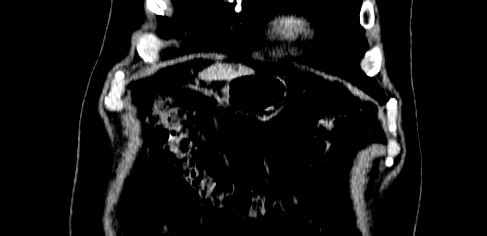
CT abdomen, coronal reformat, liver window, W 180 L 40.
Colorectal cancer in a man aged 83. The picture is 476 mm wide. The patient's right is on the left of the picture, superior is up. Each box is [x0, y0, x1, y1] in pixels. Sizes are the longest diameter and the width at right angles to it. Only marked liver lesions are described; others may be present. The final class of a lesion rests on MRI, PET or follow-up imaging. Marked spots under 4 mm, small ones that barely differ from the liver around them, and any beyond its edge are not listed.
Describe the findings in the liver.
There is a hypoattenuating focal lesion in the left lobe, subcapsular, measuring about 1.3 x 0.7 cm.
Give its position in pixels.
Its bounding box is [228, 63, 238, 71].
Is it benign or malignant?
On further imaging or long-term follow-up, it proved benign.